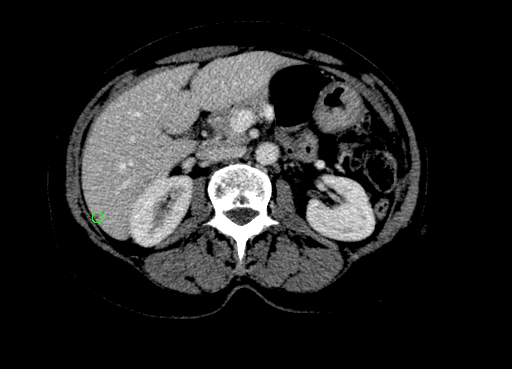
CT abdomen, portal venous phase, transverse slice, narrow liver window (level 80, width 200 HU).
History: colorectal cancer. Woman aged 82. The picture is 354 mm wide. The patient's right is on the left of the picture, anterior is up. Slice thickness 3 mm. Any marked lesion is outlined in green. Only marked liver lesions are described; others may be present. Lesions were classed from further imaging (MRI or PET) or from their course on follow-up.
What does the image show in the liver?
Hypoattenuating focal lesion in the right hepatic lobe, posteriorly, about 4 mm.
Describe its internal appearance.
It is under 1 cm, too small to characterize on CT.
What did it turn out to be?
It was classed as benign on MRI, PET or follow-up.